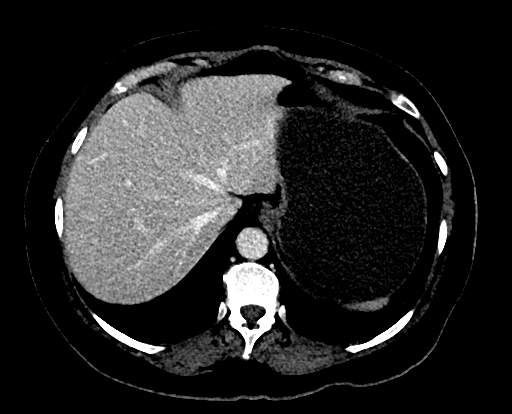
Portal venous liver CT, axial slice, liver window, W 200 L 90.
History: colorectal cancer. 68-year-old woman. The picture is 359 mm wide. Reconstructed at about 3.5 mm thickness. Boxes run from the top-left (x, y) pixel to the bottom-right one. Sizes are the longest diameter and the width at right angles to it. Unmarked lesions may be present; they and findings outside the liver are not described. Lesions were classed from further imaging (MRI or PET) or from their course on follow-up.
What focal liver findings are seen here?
No liver lesion was outlined on this slice. The liver measures about 110 HU.